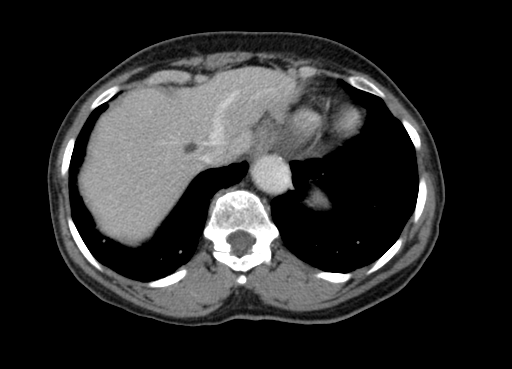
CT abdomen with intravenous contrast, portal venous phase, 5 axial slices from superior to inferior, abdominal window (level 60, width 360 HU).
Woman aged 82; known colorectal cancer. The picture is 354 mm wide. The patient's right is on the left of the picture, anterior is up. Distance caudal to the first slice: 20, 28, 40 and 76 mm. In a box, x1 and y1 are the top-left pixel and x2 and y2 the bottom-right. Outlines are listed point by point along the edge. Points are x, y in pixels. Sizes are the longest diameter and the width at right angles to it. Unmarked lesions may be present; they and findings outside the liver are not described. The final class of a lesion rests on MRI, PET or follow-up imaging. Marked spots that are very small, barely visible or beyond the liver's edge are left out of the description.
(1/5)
Hypoattenuating lesion in the liver, about 9 x 7 mm. It lies within x1=185 y1=142 x2=197 y2=152.
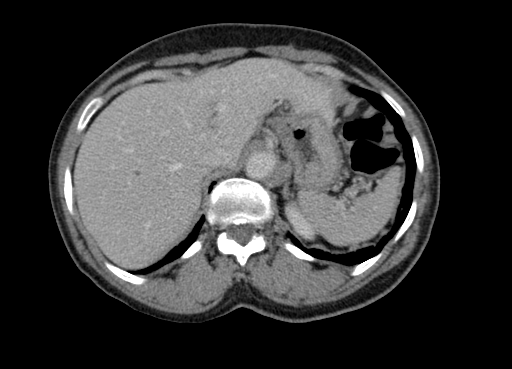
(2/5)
This slice shows a hypoattenuating focal lesion of about 5 mm in the right lobe. It is too small to characterize. Position: x1=135 y1=171 x2=141 y2=176.
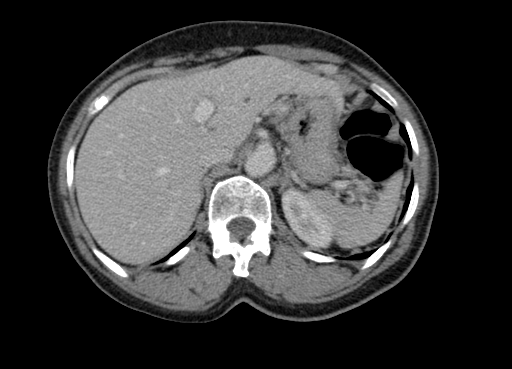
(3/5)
Hypoattenuating focal lesion in the liver, about 6 mm. It is too small to characterize on this CT alone. Position: x1=243 y1=97 x2=250 y2=103.
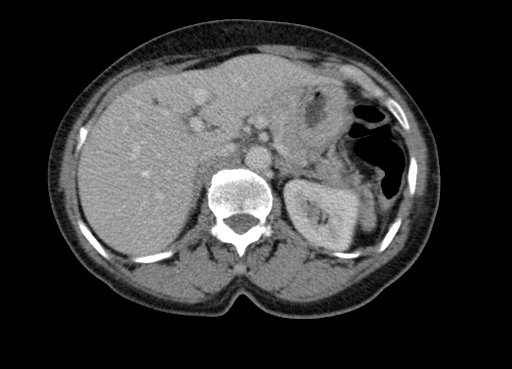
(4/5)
This slice shows a hypoattenuating focal lesion of about 6 mm in the liver. It is too small to characterize on this CT alone. Location on the image: x1=152 y1=98 x2=159 y2=105.
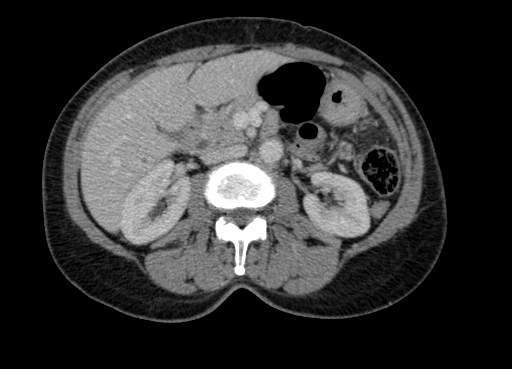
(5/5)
There is a hypoattenuating lesion in the right liver lobe, measuring about 8 x 5 mm. It is under 1 cm, too small to characterize on CT. Outline: 144,156 148,160 146,164 138,158 142,158.
Summary: Five marked liver lesions are seen on these slices.
Outcome: All of them were benign.